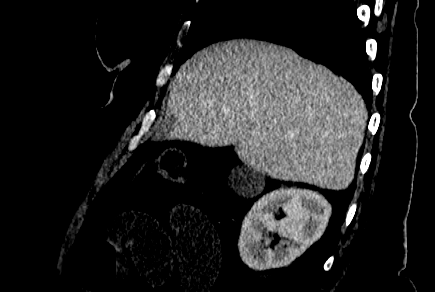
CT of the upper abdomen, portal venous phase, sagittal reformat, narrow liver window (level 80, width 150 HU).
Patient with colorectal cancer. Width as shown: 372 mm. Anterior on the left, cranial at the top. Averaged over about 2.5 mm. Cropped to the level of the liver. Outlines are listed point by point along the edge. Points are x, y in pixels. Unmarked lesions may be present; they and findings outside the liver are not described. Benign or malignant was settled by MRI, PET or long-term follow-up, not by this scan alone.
Hypoattenuating lesion in the liver, subcapsular, about 2.8 x 1.5 cm. Its attenuation is about 55 HU; the background liver is about 80 HU. Its outline runs through (165, 118) (176, 118) (173, 128) (171, 131) (168, 132) (168, 136) (166, 139) (153, 139) (155, 137) (155, 133) (161, 128) (162, 122) (164, 121). It proved malignant.